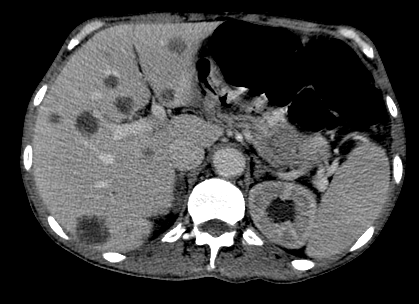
Abdominal CT with intravenous contrast, portal venous phase, axial, coronal and sagittal views through a lesion, liver window.
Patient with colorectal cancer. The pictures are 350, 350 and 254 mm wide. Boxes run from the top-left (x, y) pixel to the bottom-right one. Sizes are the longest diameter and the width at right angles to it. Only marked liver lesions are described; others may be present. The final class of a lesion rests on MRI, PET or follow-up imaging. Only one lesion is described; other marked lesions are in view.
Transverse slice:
There is a rounded hypoattenuating lesion in the right lobe, measuring about 3.0 x 2.8 cm. It measures about 30 HU relative to about 85 HU in the background liver. It lies within (76, 216) to (109, 246).
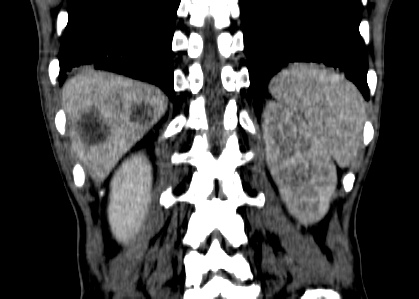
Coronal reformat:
3.5 x 3.0 cm. Location on the image: (75, 105) to (109, 145).
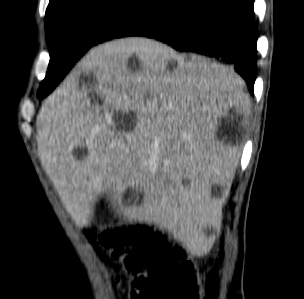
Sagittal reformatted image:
3.5 x 2.6 cm. Position: (216, 105) to (246, 145).
Summary: Across all its slices, the lesion extends 2.9 cm transverse, 2.6 cm anteroposterior and 3.4 cm craniocaudal, with a volume of about 12 mL.
Final class: Malignant.